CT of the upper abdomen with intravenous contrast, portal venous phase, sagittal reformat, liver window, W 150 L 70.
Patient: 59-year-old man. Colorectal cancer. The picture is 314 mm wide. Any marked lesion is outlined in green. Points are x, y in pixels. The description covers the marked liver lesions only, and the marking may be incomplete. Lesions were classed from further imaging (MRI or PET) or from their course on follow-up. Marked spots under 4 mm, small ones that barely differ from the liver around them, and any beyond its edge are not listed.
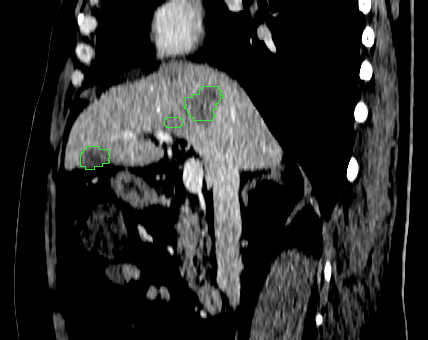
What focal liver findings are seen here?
This plane shows at least two marked liver lesions.
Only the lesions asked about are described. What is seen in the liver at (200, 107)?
Hypoattenuating lesion in the liver, about 2.9 x 2.5 cm. Its attenuation is about 60 HU; the background liver is about 85 HU. It proved to be malignant.
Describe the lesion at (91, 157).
Hypoattenuating focal lesion in the left hepatic lobe, subcapsular, about 2.2 x 1.5 cm. Its attenuation is about 40 HU; the background liver is about 80 HU. It proved malignant.